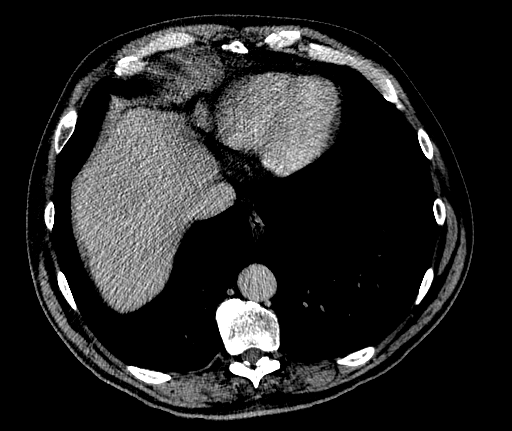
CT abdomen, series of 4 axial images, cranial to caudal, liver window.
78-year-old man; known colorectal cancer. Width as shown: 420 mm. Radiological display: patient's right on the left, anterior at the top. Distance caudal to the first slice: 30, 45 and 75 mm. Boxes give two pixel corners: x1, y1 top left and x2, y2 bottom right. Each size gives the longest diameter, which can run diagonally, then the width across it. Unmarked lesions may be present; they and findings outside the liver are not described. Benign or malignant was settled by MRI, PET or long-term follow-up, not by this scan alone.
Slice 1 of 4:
No focal liver lesion is marked on this slice.
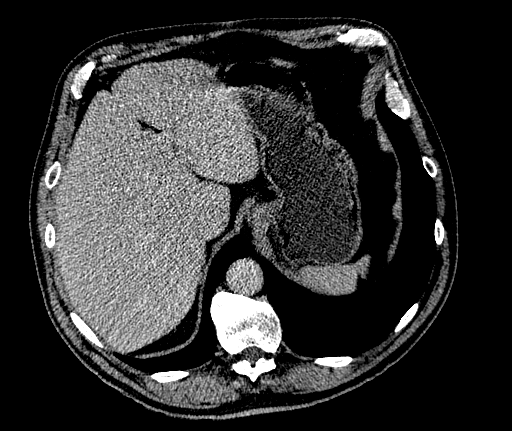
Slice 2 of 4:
No focal liver lesion is marked on this slice.
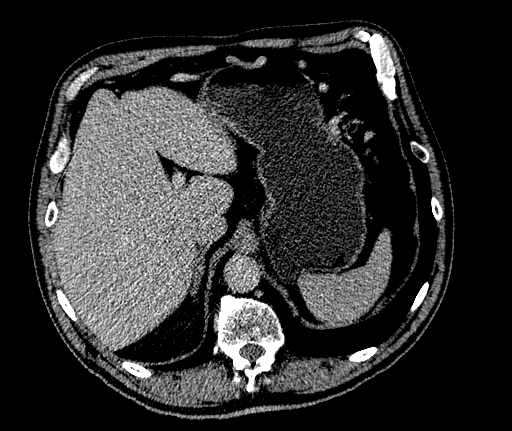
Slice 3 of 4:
No focal liver lesion is marked on this slice.
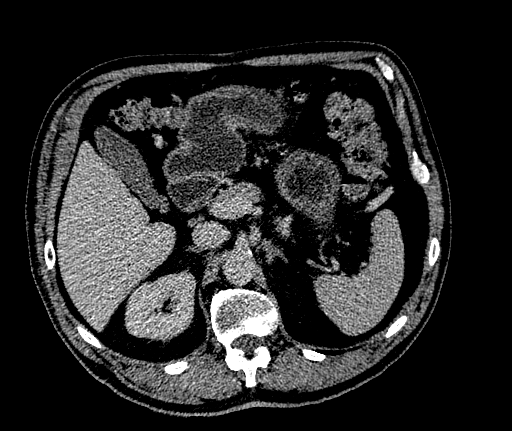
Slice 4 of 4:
No liver lesion is outlined on this slice.
Conclusion: No liver lesion was marked on any slice.